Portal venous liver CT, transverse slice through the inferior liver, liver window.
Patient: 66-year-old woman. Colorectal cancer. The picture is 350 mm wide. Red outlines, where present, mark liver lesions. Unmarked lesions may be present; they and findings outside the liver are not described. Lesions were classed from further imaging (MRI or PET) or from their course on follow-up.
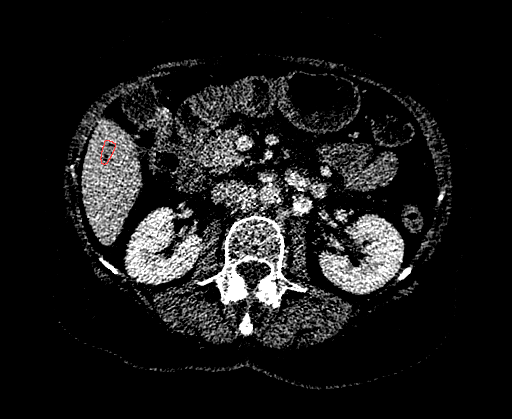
Findings: There is a hypoattenuating lesion in the right hepatic lobe, in its inferior part, measuring about 16 x 7 mm. Its attenuation is about 70 HU; the background liver is about 100 HU.
IMPRESSION: Hypoattenuating lesion in the right hepatic lobe, 16 mm on this slice.
Outcome: It proved benign.